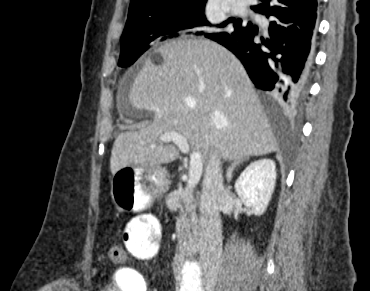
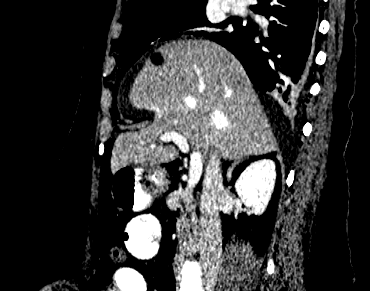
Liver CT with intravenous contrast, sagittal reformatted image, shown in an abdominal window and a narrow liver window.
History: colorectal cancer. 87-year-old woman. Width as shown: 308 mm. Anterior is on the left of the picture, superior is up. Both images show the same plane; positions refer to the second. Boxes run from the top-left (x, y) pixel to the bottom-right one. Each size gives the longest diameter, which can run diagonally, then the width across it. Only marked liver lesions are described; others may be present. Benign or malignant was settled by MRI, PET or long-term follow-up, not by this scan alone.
- Findings: This plane shows a rounded markedly hypoattenuating lesion of about 1.3 x 1.2 cm in the liver, near the dome.
- Appearance: It has about 105 HU lower attenuation than the background liver (-10 versus 95 HU). Its margin is well defined.
- Position: It lies within (149, 52) to (164, 65).
- Impression: Rounded markedly hypoattenuating lesion in the liver, 1.3 cm on this plane.
- Outcome: It proved benign.